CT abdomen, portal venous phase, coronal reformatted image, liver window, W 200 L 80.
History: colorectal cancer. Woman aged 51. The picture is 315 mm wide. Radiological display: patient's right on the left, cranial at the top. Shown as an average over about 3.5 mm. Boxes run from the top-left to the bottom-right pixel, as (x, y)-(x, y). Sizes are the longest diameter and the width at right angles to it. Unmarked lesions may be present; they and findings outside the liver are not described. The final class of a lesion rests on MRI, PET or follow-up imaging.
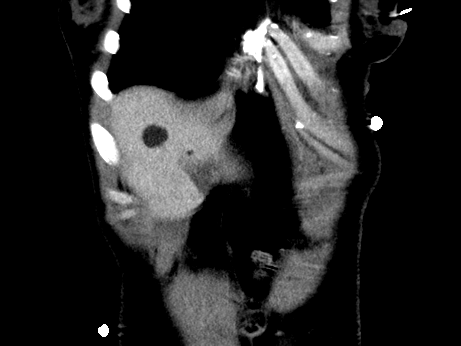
Three focal liver lesions are marked on this plane. (1) 22 x 17 mm hypoattenuating focal lesion in the left hepatic lobe, within (184, 164)-(212, 188). (2) Rounded markedly hypoattenuating focal lesion, 18 x 17 mm, about 15 HU, in the liver, within (142, 124)-(167, 147). (3) Hypoattenuating lesion, 7 x 3 mm, in the left lobe, within (186, 150)-(196, 154). Lesion 3 is too small to characterize. Lesion 1 measures about 45 HU relative to about 100 HU in the background liver. All of them were classed as benign.